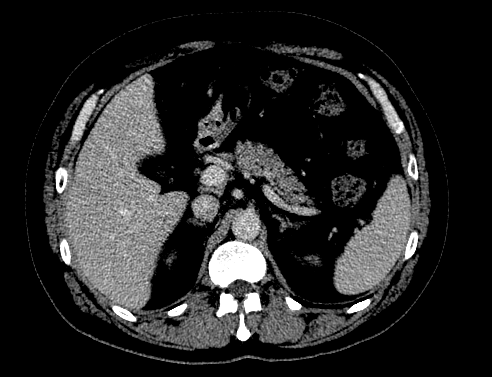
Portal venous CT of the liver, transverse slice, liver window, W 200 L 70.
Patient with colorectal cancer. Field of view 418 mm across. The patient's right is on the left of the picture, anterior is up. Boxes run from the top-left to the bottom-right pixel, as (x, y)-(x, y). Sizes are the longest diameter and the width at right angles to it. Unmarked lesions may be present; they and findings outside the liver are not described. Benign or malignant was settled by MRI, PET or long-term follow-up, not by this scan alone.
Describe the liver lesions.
No focal lesion was marked in the liver shown. The liver measures about 85 HU.